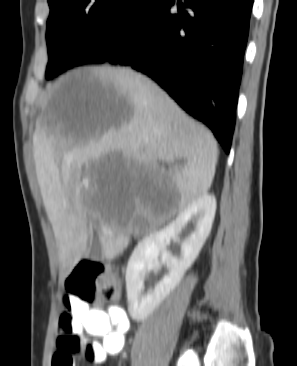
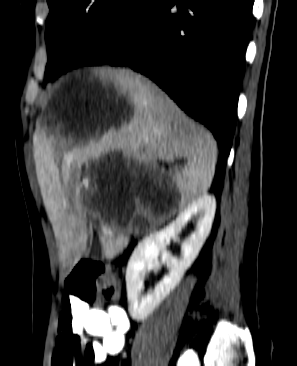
Portal venous CT of the liver, sagittal reconstruction, shown in an abdominal window and a narrow liver window.
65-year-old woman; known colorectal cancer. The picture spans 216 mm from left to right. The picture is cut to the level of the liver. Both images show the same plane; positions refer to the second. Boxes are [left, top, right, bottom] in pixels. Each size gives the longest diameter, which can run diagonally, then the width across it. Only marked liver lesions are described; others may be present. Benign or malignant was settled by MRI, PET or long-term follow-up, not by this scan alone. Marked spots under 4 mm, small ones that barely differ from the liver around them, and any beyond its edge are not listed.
Liver: One marked liver lesion is cut in two separate parts on this plane. (1) 76 by 61 mm heterogeneous lesion in the right hepatic lobe, within [81, 149, 180, 236]. (2) 71 by 59 mm heterogeneous mass in the liver, extending to the liver capsule, mostly 25 to 55 HU, within [39, 66, 134, 148]. Part 1 measures mostly 30 to 60 HU, relative to about 100 HU in the background liver.
Outcome: MRI, PET or follow-up imaging showed the lesion to be malignant.